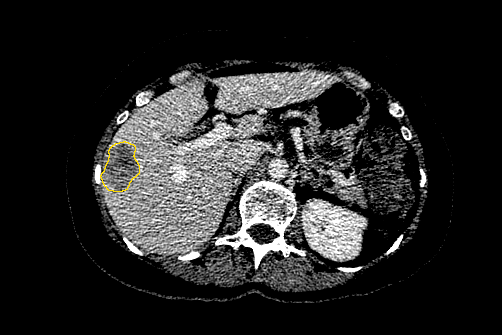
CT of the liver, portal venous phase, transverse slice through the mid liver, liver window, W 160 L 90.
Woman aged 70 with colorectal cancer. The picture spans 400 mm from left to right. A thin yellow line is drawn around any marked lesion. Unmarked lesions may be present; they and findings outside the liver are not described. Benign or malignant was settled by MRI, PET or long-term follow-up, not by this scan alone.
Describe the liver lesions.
This slice shows a hypoattenuating mass lesion of about 40 x 29 mm in the right liver lobe.
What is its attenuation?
It has about 30 HU lower attenuation than the background liver (75 versus 105 HU).
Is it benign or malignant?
Malignant lesion.